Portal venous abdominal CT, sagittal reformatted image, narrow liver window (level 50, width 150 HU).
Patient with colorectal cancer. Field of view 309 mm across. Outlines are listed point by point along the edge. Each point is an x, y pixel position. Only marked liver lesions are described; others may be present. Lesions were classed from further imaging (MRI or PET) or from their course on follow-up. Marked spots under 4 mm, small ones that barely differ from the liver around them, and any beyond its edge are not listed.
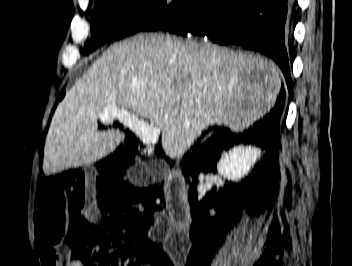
- Findings: This plane shows three marked areas that are joined on neighboring planes. (1) Mildly hypoattenuating mass lesion, 58 x 47 mm, in the right liver lobe, posteriorly, with the plane passing through its left margin, outline 242,61 259,61 259,66 268,68 275,78 274,95 268,98 268,108 258,115 247,116 252,119 246,120 226,115 224,107 231,103 228,99 220,100 220,95 216,94 231,92 227,90 236,86 239,71 247,70. (2) Mildly hypoattenuating lesion, 18 x 14 mm, in the right lobe, with the plane passing through its left margin, outline 174,72 183,72 184,75 187,75 189,83 185,84 185,88 180,88 179,85 175,85 174,83 171,82 173,81 171,79 173,75 171,74. (3) 18 x 13 mm mildly hypoattenuating focal lesion in the right hepatic lobe, with the plane passing through its left margin, outline 165,96 176,96 176,97 171,96 170,101 174,102 175,99 181,100 183,101 181,102 181,104 183,105 181,106 181,108 173,109 164,108 169,106 168,104 165,104 165,102 169,101 165,100.
- Appearance: Part 1 has about 10 HU lower attenuation than the adjacent liver (55 versus 65 HU).
- Outcome: The lesion proved malignant.